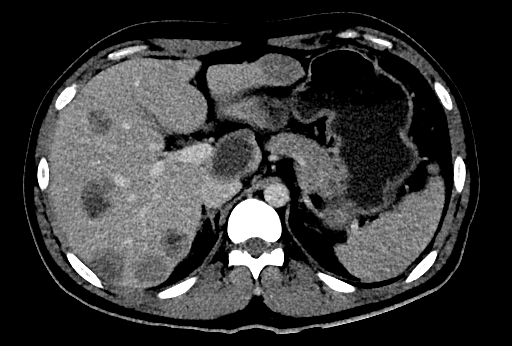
CT abdomen, portal venous phase, axial slice, narrow liver window (level 80, width 200 HU).
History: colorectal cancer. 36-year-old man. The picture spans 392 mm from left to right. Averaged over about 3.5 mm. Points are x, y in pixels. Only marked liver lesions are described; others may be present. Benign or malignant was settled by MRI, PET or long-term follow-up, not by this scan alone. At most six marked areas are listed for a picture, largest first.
Description: This slice shows six marked areas in the liver. Areas 2 and 3 are parts of one outlined lesion. (1) 3.8 x 3.0 cm hypoattenuating lesion in the liver, at (239, 156). (2) 2.9 x 2.5 cm hypoattenuating lesion in the right liver lobe, posteriorly, at (109, 265). (3) 2.7 x 2.5 cm rounded hypoattenuating lesion in the right liver lobe, at (95, 202). (4) 2.6 x 2.0 cm hypoattenuating lesion in the right hepatic lobe, posteriorly, at (153, 267). (5) 2.1 x 1.8 cm round heterogeneous lesion in the right liver lobe, posteriorly, mostly 30 to 60 HU, at (173, 242). (6) 2.1 x 1.6 cm hypoattenuating lesion in the right liver lobe, at (101, 125). Area 1 measures about 30 HU relative to about 85 HU in the background liver.
Conclusion: Multiple liver lesions, up to 3.8 cm here.
Outcome: MRI, PET or follow-up imaging showed all of them to be malignant.